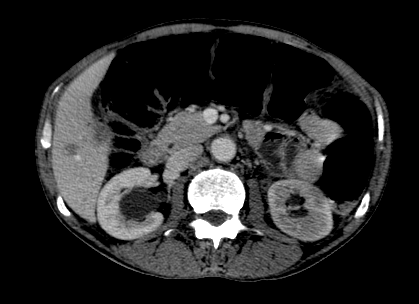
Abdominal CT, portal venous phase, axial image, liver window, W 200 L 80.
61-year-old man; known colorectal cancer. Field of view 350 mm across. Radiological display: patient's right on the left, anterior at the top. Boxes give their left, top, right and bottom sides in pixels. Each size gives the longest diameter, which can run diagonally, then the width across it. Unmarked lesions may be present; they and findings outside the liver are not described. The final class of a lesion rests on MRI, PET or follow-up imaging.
This slice shows two marked liver lesions. (1) 1.2 x 1.0 cm round hypoattenuating lesion in the right hepatic lobe, with the slice passing through its inferior margin, within left=96, top=127, right=109, bottom=140. (2) Rounded hypoattenuating focal lesion, 1.1 x 1.0 cm, about 60 HU, in the right lobe, within left=66, top=143, right=78, bottom=154. Lesion 1 measures about 50 HU relative to about 75 HU in the adjacent liver. Both proved malignant.